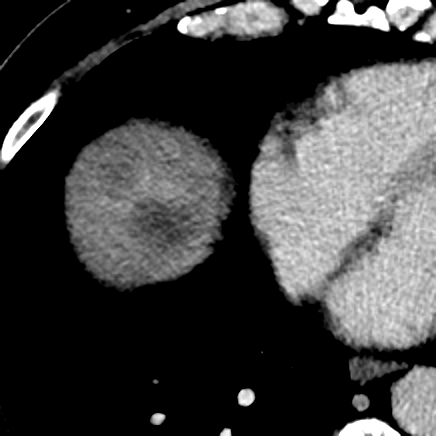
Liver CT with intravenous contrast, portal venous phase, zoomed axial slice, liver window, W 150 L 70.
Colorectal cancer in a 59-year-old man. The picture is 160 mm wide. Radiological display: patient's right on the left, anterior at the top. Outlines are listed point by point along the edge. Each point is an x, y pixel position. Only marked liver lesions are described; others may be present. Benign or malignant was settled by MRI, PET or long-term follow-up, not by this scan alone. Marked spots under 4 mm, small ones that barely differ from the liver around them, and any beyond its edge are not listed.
Liver: This slice shows an ovoid hypoattenuating lesion of about 2.5 x 1.8 cm in the liver. It measures about 40 HU relative to about 65 HU in the background liver. Its outline runs through (148, 200) (160, 206) (195, 206) (195, 227) (183, 245) (154, 249) (138, 237) (136, 230) (132, 229) (132, 216).
Summary: Ovoid hypoattenuating lesion of 2.5 cm in the liver.
Final class: Malignant.